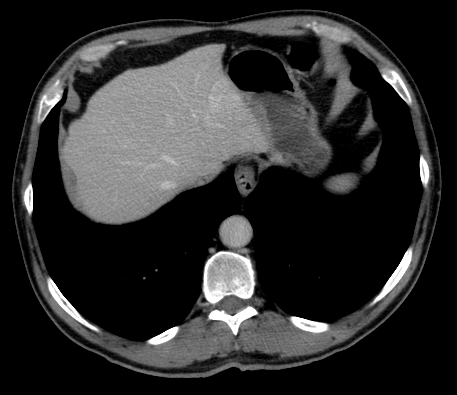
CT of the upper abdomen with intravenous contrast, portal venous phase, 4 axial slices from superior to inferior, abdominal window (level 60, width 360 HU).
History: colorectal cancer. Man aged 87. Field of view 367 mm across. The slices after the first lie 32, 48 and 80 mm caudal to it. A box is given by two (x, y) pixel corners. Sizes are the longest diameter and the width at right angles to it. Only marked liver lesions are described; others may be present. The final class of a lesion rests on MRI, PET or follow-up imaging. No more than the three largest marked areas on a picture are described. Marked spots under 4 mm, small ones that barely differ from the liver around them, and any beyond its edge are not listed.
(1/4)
No liver lesion was outlined on this slice. The liver measures about 95 HU.
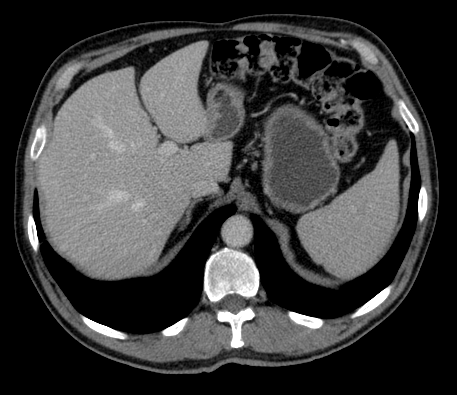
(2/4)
No focal lesion was marked in the liver shown. The liver measures about 90 HU.
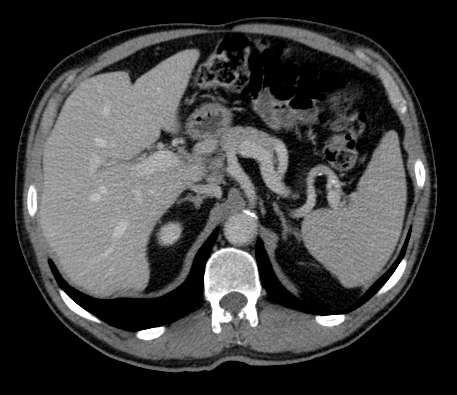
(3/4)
No focal liver lesion is marked on this slice. Liver attenuation is about 95 HU.
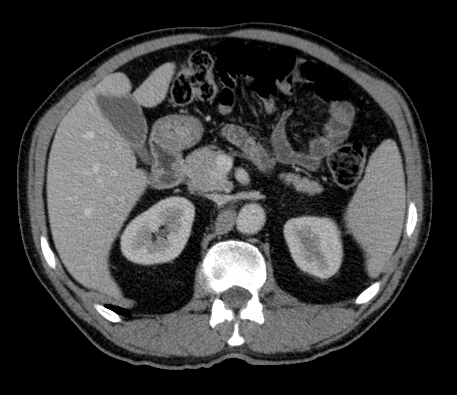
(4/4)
No liver lesion is outlined on this slice. The liver measures about 95 HU.
IMPRESSION: No focal liver lesion, benign or malignant, was marked in this scan.